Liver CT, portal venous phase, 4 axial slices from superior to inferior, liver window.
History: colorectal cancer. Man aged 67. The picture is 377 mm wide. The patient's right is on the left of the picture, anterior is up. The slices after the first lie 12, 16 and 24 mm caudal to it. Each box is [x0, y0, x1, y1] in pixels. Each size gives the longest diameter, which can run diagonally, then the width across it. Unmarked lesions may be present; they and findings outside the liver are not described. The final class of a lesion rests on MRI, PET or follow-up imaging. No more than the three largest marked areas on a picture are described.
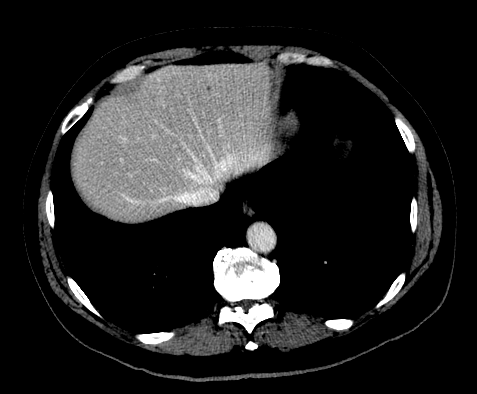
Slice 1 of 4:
Hypoattenuating lesion in the left lobe, about 4 mm. It is too small to characterize. Position: [207, 86, 211, 90].
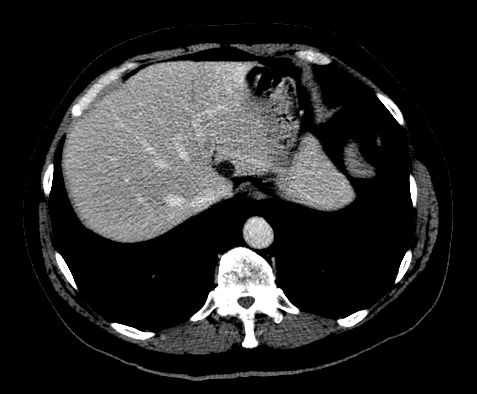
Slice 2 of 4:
There is a markedly hypoattenuating lesion in the left lobe, measuring about 15 x 13 mm. Its attenuation is about 0 HU; the background liver is about 90 HU. Its margin is well defined. It lies within [218, 160, 234, 177].
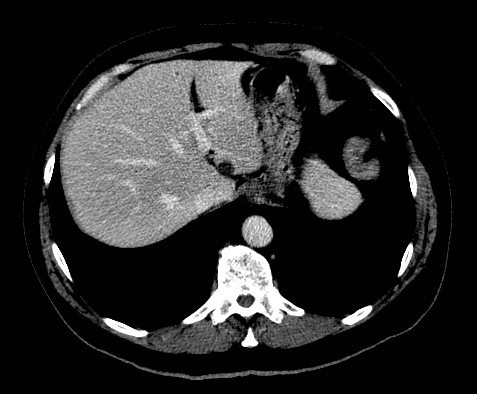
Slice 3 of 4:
Two marked liver lesions are seen on this slice. (1) 11 x 10 mm rounded markedly hypoattenuating focal lesion in the left lobe, within [219, 162, 231, 175]. (2) Hypoattenuating focal lesion, 5 mm, in the left lobe, within [174, 71, 179, 75]. Lesion 2 is too small to characterize on this CT alone. Lesion 1 has about 85 HU lower attenuation than the background liver (5 versus 90 HU). It is well defined.
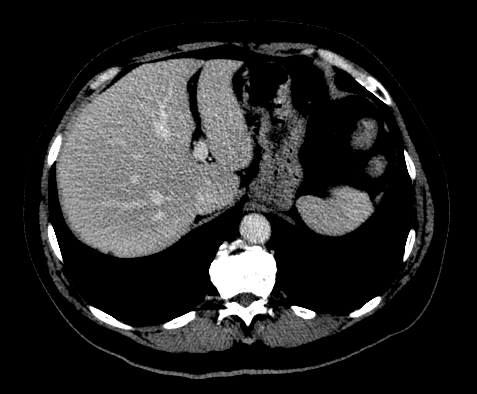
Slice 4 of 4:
There is a hypoattenuating lesion in the right hepatic lobe, posteriorly, subcapsular, measuring about 6 mm. It is too small to characterize. Its bounding box is [107, 249, 113, 256].
Summary: The scan shows four marked liver lesions in both lobes. Over all its slices, the largest spans 16 mm transverse, 17 mm anteroposterior and 18 mm craniocaudal, volume about 1.7 mL.
Outcome: MRI, PET or follow-up imaging showed all of them to be benign.